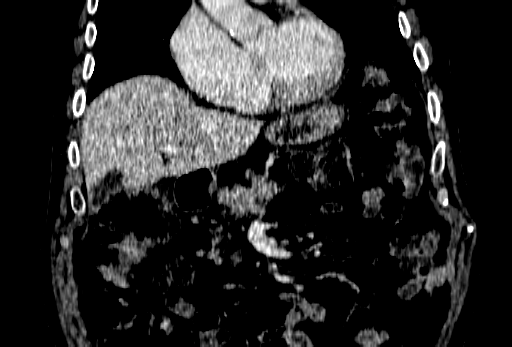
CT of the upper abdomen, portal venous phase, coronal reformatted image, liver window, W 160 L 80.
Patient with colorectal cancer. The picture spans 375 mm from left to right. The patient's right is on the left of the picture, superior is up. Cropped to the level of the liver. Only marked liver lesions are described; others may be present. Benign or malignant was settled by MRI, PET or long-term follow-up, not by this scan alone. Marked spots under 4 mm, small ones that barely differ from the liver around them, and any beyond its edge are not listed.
No liver lesion is outlined on this plane. The liver measures about 95 HU.